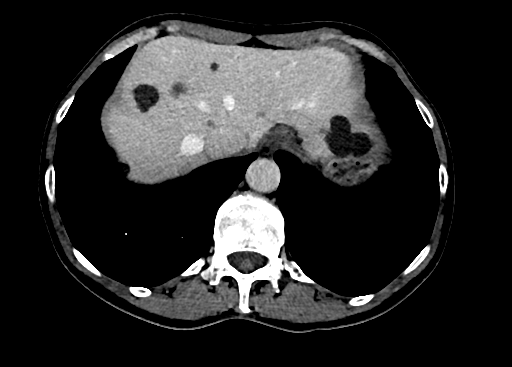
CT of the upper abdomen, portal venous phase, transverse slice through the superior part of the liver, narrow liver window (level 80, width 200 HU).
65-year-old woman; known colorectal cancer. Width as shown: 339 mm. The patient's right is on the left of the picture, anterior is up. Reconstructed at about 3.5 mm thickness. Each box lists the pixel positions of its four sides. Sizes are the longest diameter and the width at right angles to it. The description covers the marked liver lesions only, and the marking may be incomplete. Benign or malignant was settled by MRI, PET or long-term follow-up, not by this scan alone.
This slice shows five marked liver lesions. (1) 33 x 25 mm markedly hypoattenuating lesion mainly in the left lobe, within left=324, top=114, right=370, bottom=158. (2) 18 x 17 mm rounded markedly hypoattenuating lesion in the liver, within left=133, top=84, right=159, bottom=111. (3) 11 x 9 mm rounded hypoattenuating lesion in the liver, with the slice passing through its inferior margin, within left=172, top=83, right=186, bottom=96. (4) 7 mm hypoattenuating lesion in the left hepatic lobe, within left=210, top=62, right=219, bottom=71. (5) Hypoattenuating lesion, 6 mm, in the right lobe, subcapsular, with the slice passing through its superior margin, within left=121, top=164, right=128, bottom=171. Lesion 4 is too small to characterize on this CT alone. Lesion 1 has about 105 HU lower attenuation than the adjacent liver (-5 versus 100 HU). All of them proved benign.